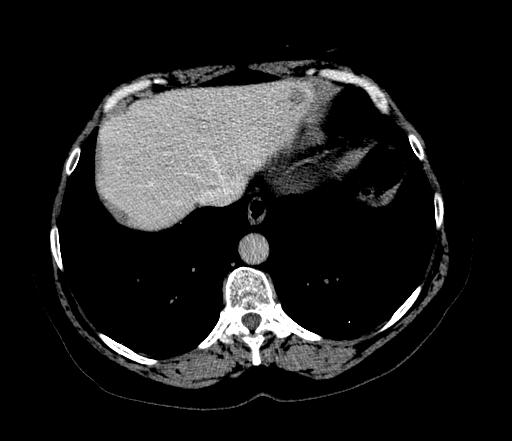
CT of the liver with intravenous contrast, axial, coronal and sagittal views through a lesion, narrow liver window (level 60, width 180 HU).
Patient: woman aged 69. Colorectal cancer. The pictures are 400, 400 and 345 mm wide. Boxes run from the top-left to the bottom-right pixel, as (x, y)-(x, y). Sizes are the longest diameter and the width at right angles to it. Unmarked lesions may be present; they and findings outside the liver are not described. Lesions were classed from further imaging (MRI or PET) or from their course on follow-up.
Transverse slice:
Round mildly hypoattenuating lesion in the left liver lobe, about 16 x 15 mm. It measures about 60 HU relative to about 80 HU in the adjacent liver. Its bounding box is (289, 86)-(308, 105).
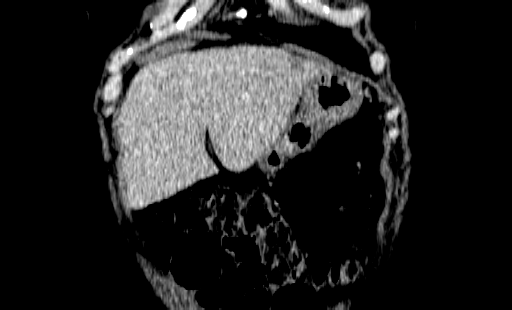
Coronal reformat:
16 x 13 mm. It lies within (288, 56)-(308, 71).
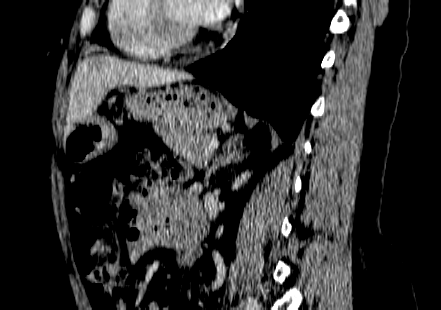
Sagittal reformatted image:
16 x 13 mm. Its bounding box is (85, 56)-(105, 71).
Impression: Over all its slices, the lesion spans 16 mm transverse, 17 mm anteroposterior and 12 mm craniocaudal, volume about 1.6 mL.
Final class: It proved malignant.